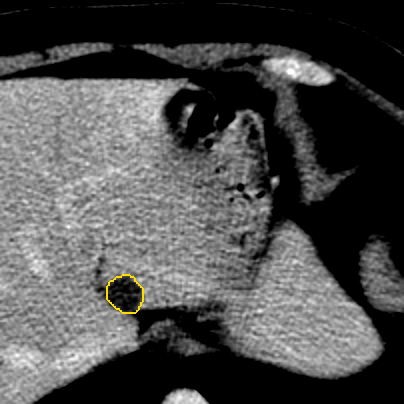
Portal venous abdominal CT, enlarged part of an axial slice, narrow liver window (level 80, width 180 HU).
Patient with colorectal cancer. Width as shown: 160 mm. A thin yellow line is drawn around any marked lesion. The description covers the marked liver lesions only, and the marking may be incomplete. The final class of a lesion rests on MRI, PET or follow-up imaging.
Liver: This slice shows a markedly hypoattenuating lesion of about 15 x 13 mm in the left hepatic lobe. It measures about 0 HU relative to about 90 HU in the background liver. It is well circumscribed.
Summary: Markedly hypoattenuating lesion in the left hepatic lobe, up to 15 mm here.
Outcome: It was classed as benign on MRI, PET or follow-up.